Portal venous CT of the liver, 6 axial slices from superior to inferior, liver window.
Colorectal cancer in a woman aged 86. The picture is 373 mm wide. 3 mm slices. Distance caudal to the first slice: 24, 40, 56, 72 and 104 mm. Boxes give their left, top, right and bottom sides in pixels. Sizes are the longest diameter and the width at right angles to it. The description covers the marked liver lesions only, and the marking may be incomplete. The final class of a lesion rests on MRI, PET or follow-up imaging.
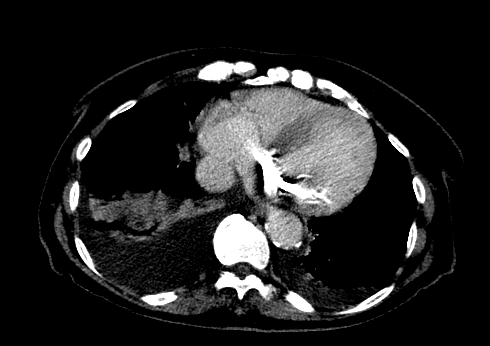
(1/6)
No liver lesion is outlined on this slice.
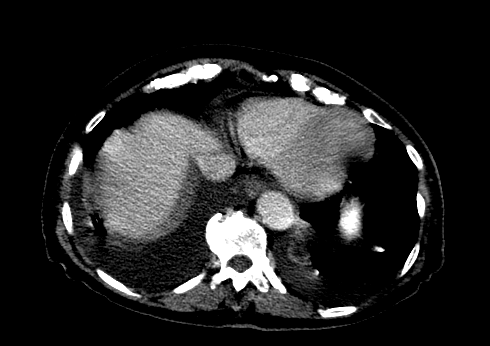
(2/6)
No focal lesion was marked in the liver shown.
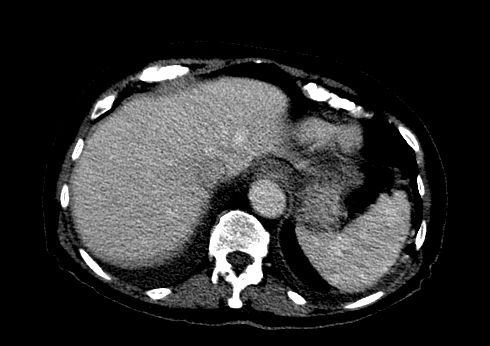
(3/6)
No focal lesion was marked in the liver shown.
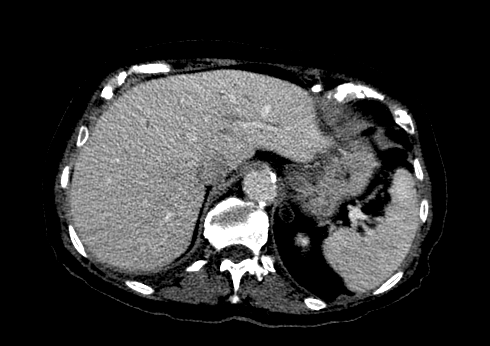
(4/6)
No liver lesion was outlined on this slice.
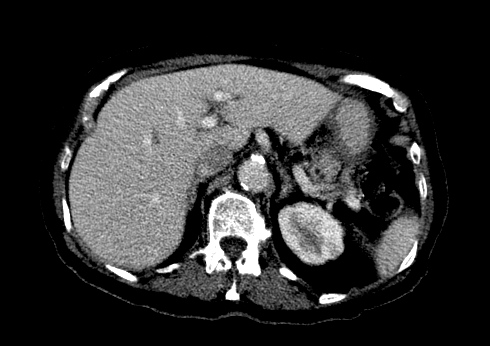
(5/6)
No liver lesion is outlined on this slice.
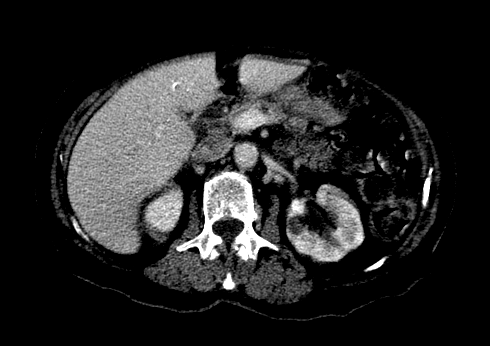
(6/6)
No liver lesion was outlined on this slice.
Conclusion: No liver lesion was marked on any slice.